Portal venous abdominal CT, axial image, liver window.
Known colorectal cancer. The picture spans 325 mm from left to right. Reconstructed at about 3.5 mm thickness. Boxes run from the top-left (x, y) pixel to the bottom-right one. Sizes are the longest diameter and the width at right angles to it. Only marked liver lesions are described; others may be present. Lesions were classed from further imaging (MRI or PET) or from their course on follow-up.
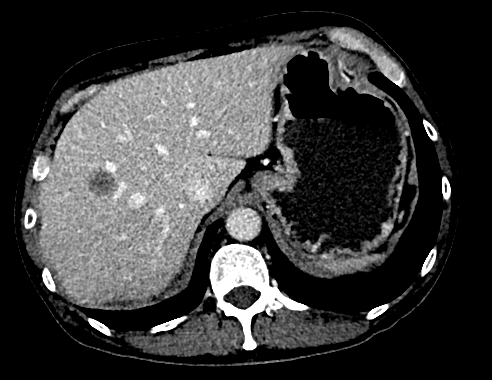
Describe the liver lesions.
This slice shows a rounded hypoattenuating lesion of about 2.1 x 1.9 cm in the right hepatic lobe.
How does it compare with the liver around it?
It measures about 65 HU relative to about 105 HU in the background liver.
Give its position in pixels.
Position: (86, 170) to (117, 196).
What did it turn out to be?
It was classed as malignant on MRI, PET or follow-up.